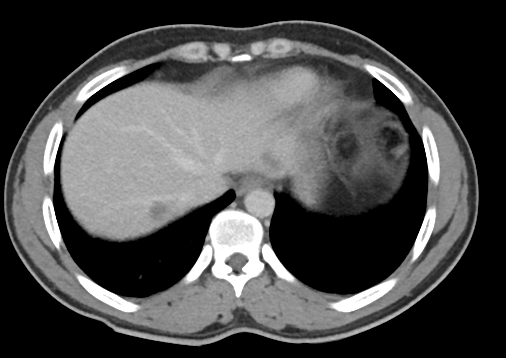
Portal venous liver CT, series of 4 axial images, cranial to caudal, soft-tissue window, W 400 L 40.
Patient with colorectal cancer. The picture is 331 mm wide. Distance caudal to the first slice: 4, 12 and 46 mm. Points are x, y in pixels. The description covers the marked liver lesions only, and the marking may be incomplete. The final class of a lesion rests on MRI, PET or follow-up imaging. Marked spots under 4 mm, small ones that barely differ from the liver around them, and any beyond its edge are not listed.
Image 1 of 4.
Two marked liver lesions are seen on this slice. (1) Rounded hypoattenuating lesion, 1.5 x 1.3 cm, in the right lobe, at (159, 211). (2) Hypoattenuating lesion, 1.6 x 1.0 cm, about 60 HU, in the liver, at (268, 158). Lesion 1 measures about 50 HU relative to about 105 HU in the background liver.
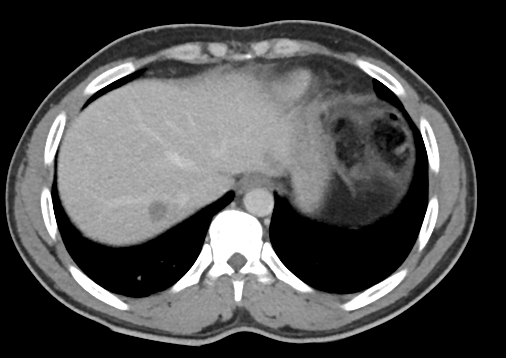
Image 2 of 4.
Two marked liver lesions are seen on this slice. (1) 1.5 x 1.4 cm round hypoattenuating focal lesion in the right lobe, at (158, 211). (2) 1.5 x 0.8 cm hypoattenuating lesion in the liver, about 65 HU, at (268, 158). Lesion 1 has about 50 HU lower attenuation than the background liver (50 versus 100 HU).
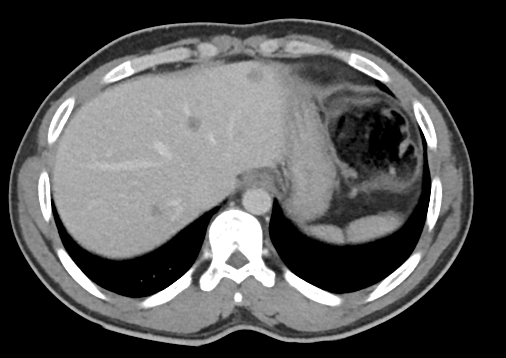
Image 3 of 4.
At least two marked liver lesions are seen on this slice. (1) 1.2 x 1.0 cm hypoattenuating focal lesion in the left lobe, at (255, 75). (2) 0.9 cm hypoattenuating lesion in the liver, at (194, 124). Lesion 2 is too small to characterize on this CT alone. Lesion 1 measures about 75 HU relative to about 110 HU in the background liver.
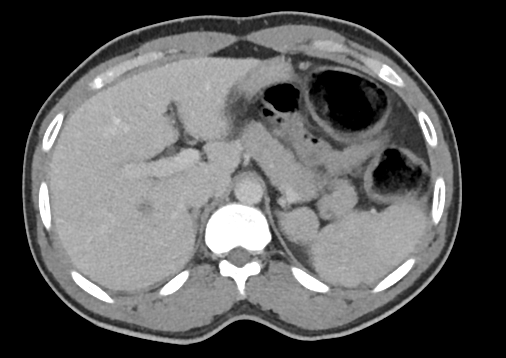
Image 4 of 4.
A hypoattenuating focal lesion is seen in the right liver lobe; it measures about 1.3 x 1.2 cm on this slice. It has about 40 HU lower attenuation than the background liver (65 versus 105 HU). Location on the image: (145, 207).
Impression: Five marked liver lesions are seen on these slices in both lobes. Over all slices, the largest by volume is 1.4 x 1.4 x 2.0 cm in extent (transverse x anteroposterior x craniocaudal), about 1.9 mL.
Outcome: All of them were classed as benign on MRI, PET or follow-up.